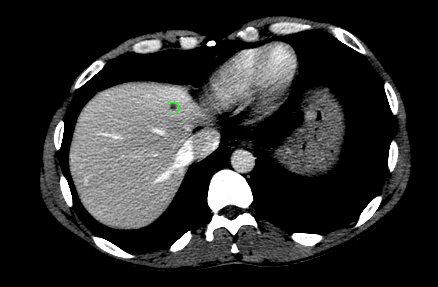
CT abdomen, portal venous phase, axial slice, liver window.
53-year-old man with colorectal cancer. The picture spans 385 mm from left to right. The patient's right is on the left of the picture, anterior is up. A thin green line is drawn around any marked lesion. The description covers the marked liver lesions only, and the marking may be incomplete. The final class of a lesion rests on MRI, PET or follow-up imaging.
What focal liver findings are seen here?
There is a hypoattenuating lesion in the liver, measuring about 8 mm.
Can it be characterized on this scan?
It is too small to characterize on this CT alone.
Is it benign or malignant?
On further imaging or long-term follow-up, it proved benign.